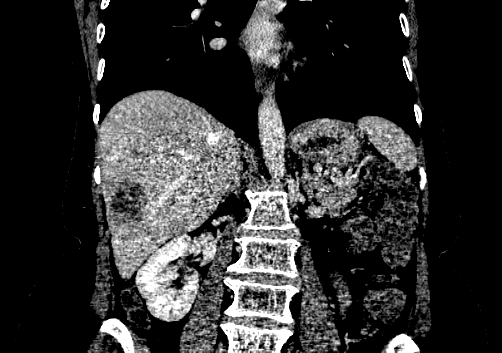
Abdominal CT with intravenous contrast, portal venous phase, coronal reconstruction, narrow liver window (level 90, width 160 HU).
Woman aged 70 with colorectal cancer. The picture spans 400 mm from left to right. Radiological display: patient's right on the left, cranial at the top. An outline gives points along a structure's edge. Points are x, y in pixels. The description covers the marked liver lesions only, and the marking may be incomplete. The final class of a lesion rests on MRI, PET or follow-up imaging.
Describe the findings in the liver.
There is a heterogeneous mass lesion in the right lobe, measuring about 45 by 37 mm.
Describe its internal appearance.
Most of it measures between 35 and 85 HU, relative to about 105 HU in the background liver. Its center has lower attenuation than its periphery.
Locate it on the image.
Its outline runs through 107,178 129,178 131,183 137,183 144,189 145,205 139,208 139,211 143,212 143,216 141,221 135,226 131,226 130,229 113,229 110,224 109,209 112,206 106,202 108,193 104,185.
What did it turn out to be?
It proved malignant.